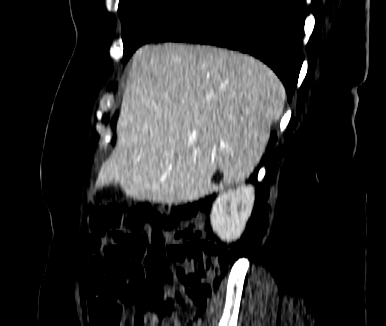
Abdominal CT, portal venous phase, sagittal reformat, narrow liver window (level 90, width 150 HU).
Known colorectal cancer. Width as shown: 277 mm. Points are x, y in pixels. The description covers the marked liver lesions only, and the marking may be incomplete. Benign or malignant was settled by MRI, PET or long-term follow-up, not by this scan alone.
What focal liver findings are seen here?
Hypoattenuating lesion in the right hepatic lobe, about 11 x 8 mm.
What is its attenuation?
Its attenuation is about 25 HU; the background liver is about 110 HU. It is well defined.
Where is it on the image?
Position: (217, 175).
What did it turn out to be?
Benign lesion.